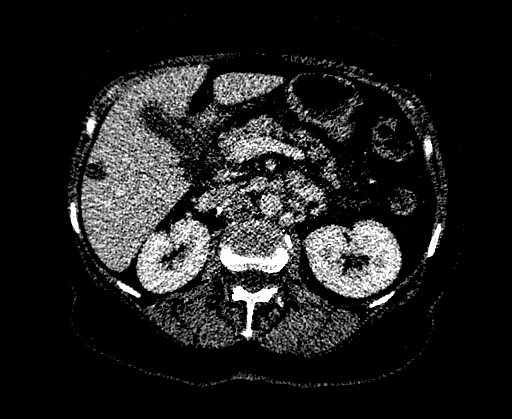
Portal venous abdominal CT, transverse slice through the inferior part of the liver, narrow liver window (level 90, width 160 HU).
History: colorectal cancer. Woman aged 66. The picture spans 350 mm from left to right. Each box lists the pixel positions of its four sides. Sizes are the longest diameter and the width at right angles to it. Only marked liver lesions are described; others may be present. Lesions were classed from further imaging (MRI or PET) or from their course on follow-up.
This slice shows two marked liver lesions. (1) 1.7 x 1.5 cm round hypoattenuating lesion in the right lobe, inferiorly, subcapsular, within left=85, top=159, right=110, bottom=180. (2) 0.8 x 0.5 cm hypoattenuating lesion in the liver, with the slice passing through its inferior margin, within left=183, top=171, right=191, bottom=181. Lesion 1 measures about 15 HU relative to about 100 HU in the background liver. It is well defined. On further imaging or long-term follow-up, both proved benign.